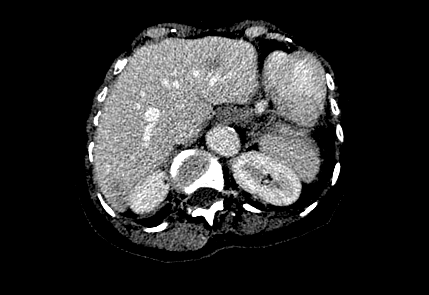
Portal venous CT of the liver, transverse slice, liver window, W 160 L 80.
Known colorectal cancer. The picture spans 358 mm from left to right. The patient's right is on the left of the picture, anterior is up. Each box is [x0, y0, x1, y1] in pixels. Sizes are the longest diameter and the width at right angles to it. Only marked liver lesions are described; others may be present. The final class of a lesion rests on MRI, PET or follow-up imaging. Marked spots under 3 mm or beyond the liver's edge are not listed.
At least two marked liver lesions are seen on this slice. (1) 0.6 cm hypoattenuating lesion in the left liver lobe, with the slice passing through its inferior margin, within [212, 60, 219, 65]. (2) Nearly isoattenuating lesion, 0.6 x 0.3 cm, in the right lobe, with the slice passing through its inferior margin, within [124, 188, 127, 194]. Both proved malignant.